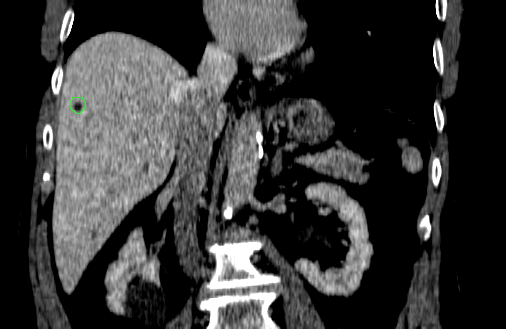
CT abdomen with intravenous contrast, portal venous phase, coronal reconstruction, liver window.
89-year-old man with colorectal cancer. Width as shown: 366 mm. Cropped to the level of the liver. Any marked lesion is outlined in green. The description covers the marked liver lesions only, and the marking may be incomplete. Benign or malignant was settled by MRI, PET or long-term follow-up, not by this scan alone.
{"findings": "Hypoattenuating focal lesion in the right liver lobe, about 8 mm.", "appearance": "It is under 1 cm, too small to characterize on CT.", "impression": "Hypoattenuating focal lesion in the right liver lobe, 8 mm on this plane.", "outcome": "MRI, PET or follow-up imaging showed it to be benign."}